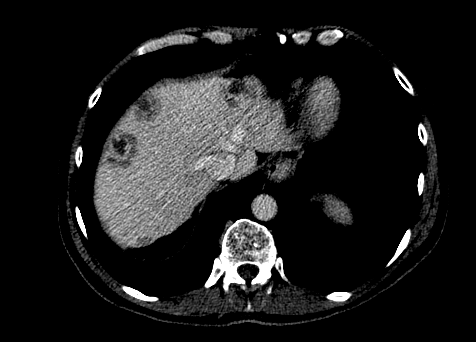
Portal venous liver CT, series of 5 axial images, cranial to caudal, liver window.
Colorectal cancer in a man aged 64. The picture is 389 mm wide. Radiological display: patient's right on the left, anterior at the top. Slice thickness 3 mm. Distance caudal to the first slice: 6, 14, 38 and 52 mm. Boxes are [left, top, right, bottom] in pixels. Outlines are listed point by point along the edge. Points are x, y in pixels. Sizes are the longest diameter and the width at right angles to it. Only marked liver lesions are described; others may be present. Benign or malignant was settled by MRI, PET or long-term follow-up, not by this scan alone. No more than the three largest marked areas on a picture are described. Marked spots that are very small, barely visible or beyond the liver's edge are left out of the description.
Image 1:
At least five marked liver lesions are seen on this slice. (1) Heterogeneous lesion, 3.5 x 2.8 cm, in the left hepatic lobe, subcapsular, within [220, 73, 259, 108]. (2) 2.9 x 2.7 cm rounded heterogeneous lesion in the right liver lobe, mostly 40 to 90 HU, within [106, 134, 137, 167]. (3) Heterogeneous lesion, 2.7 x 2.2 cm, mostly 50 to 80 HU, in the liver, within [135, 92, 160, 122]. Lesion 1's attenuation varies from about 40 to 85 HU, relative to about 105 HU in the background liver.
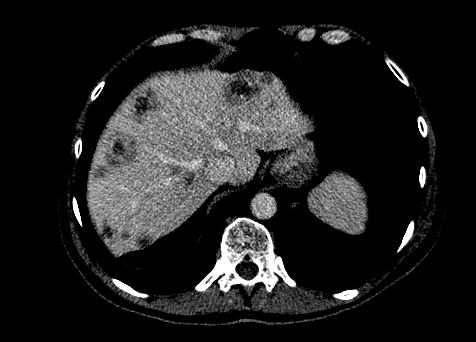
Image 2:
At least ten marked liver lesions are seen on this slice. (1) Ovoid heterogeneous lesion, 4.5 x 2.8 cm, in the left hepatic lobe, subcapsular, within [222, 70, 274, 105]. (2) 2.8 x 2.8 cm heterogeneous lesion in the right liver lobe, mostly 50 to 90 HU, within [106, 133, 135, 165]. (3) Heterogeneous lesion, 2.8 x 2.0 cm, mostly 40 to 70 HU, in the liver, within [135, 88, 157, 120]. Most of lesion 1 measures between 35 and 80 HU, relative to about 100 HU in the background liver.
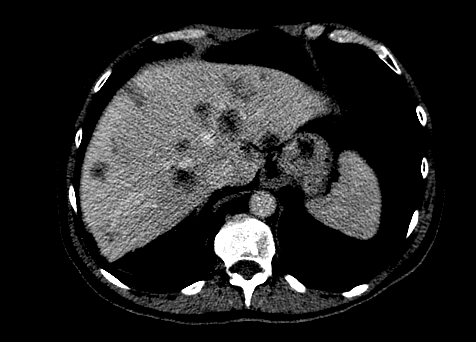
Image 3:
This slice shows at least eight marked areas in the liver. Areas 1 and 3 are parts of one outlined lesion. (1) Heterogeneous lesion, 2.4 x 2.1 cm, in the left lobe, within [218, 109, 243, 138]. (2) Irregularly shaped hypoattenuating mass lesion, 3.6 x 2.1 cm, about 80 HU, in the left liver lobe, within [227, 72, 268, 101]. (3) 3.4 x 1.8 cm heterogeneous lesion mostly in the left hepatic lobe, mostly 30 to 70 HU, outline 266,134 276,135 279,138 279,142 265,149 263,152 264,154 259,158 255,158 253,160 246,159 240,149 243,142 245,141 251,142 258,145 260,140. Area 1 measures mostly 35 to 65 HU, relative to about 100 HU in the background liver.
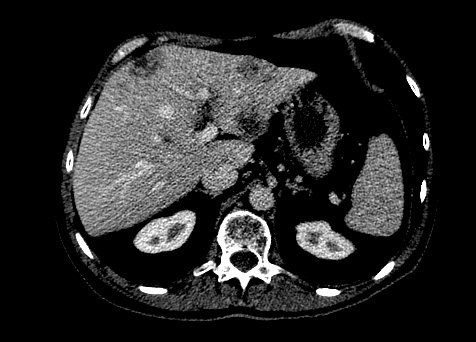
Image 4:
This slice shows four marked areas in the liver. Some of them join outside this slice. (1) Round hypoattenuating lesion, 2.7 x 2.6 cm, in the left liver lobe, within [235, 109, 265, 141]. (2) Heterogeneous lesion, 2.9 x 2.0 cm, mostly 40 to 80 HU, in the liver, within [130, 52, 162, 76]. (3) Rounded hypoattenuating lesion, 1.9 x 1.8 cm, about 70 HU, in the left liver lobe, within [237, 57, 261, 81]. Area 1 has about 45 HU lower attenuation than the background liver (50 versus 95 HU).
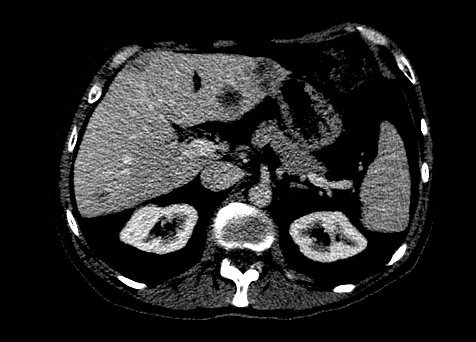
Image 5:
This slice shows at least four marked liver lesions. (1) Rounded hypoattenuating focal lesion, 2.8 x 2.7 cm, in the left lobe, subcapsular, within [251, 59, 282, 92]. (2) 1.9 x 1.9 cm rounded hypoattenuating focal lesion in the left lobe, about 50 HU, within [218, 87, 241, 109]. (3) Hypoattenuating lesion, 0.9 cm, in the right lobe, within [96, 192, 106, 202]. Lesion 1's attenuation is about 65 HU; the background liver is about 95 HU.
IMPRESSION: Disseminated liver lesions, more than 15 in both lobes. Across all its slices, the largest extends 5.5 cm transverse, 4.4 cm anteroposterior and 7.2 cm craniocaudal, with a volume of about 31 mL.
Outcome: On further imaging or long-term follow-up, all of them proved benign.